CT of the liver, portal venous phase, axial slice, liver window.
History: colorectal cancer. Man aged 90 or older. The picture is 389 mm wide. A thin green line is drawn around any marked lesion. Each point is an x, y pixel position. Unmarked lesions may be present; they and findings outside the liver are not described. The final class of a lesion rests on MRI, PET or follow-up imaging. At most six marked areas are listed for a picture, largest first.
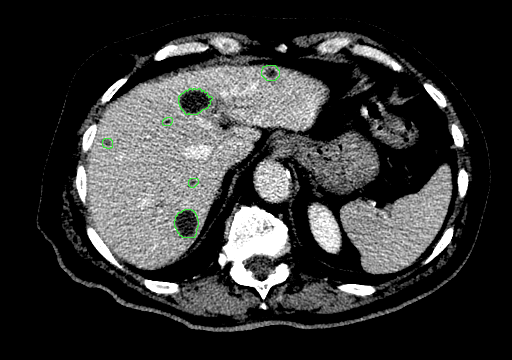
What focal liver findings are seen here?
This slice shows six marked liver lesions. (1) Oval markedly hypoattenuating focal lesion, 2.5 x 1.9 cm, in the liver, at (192, 102). (2) Markedly hypoattenuating focal lesion, 2.1 x 1.7 cm, about 10 HU, in the right lobe, posteriorly, at (186, 222). (3) Hypoattenuating focal lesion, 1.1 x 0.9 cm, about 30 HU, in the left lobe, at (270, 73). (4) Hypoattenuating focal lesion, 0.6 cm, in the right liver lobe, at (107, 143). (5) 0.5 cm hypoattenuating lesion in the right lobe, at (192, 182). (6) 0.5 x 0.3 cm hypoattenuating lesion in the liver, at (167, 121). Lesions 4, 5 and 6 are under 1 cm, too small to characterize on CT.
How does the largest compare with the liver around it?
Lesion 1 measures about 5 HU relative to about 90 HU in the background liver. It is well circumscribed.
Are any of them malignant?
All of them proved benign.